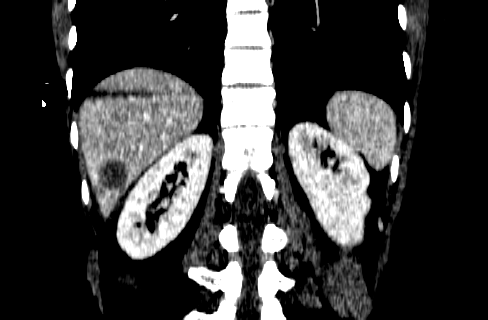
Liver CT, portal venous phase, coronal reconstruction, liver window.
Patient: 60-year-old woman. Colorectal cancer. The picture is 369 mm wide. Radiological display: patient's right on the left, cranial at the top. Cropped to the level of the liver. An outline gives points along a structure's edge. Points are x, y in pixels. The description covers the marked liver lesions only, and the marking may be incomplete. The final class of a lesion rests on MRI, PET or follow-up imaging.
Round hypoattenuating lesion in the right hepatic lobe, about 2.5 x 2.3 cm. It measures about 45 HU relative to about 105 HU in the background liver. Its edge follows 107,159 119,159 128,169 128,179 127,182 124,183 121,190 110,190 109,187 105,187 105,185 101,182 99,176 100,167. On further imaging or long-term follow-up, it proved malignant.